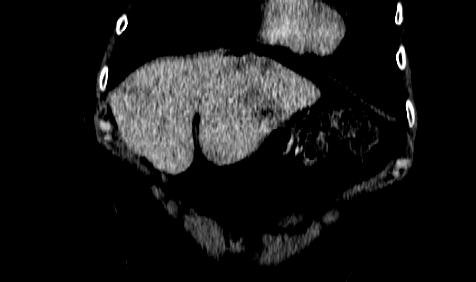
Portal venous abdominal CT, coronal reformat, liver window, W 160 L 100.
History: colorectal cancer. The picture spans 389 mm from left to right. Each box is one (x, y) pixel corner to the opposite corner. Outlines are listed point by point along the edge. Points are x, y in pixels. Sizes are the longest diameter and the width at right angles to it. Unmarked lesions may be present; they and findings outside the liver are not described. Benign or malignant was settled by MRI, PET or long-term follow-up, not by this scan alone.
- Findings: Three marked areas are seen in the liver on this plane. Areas 1 and 2 join outside this plane. (1) 4.4 x 2.9 cm hypoattenuating mass in the left hepatic lobe, outline 250,78 261,83 262,95 257,98 257,103 261,103 264,98 270,98 278,105 282,105 282,117 273,126 260,124 259,121 253,119 251,108 243,104 240,93 243,83 246,81 248,83. (2) Hypoattenuating lesion, 4.0 x 2.1 cm, in the left lobe, subcapsular, within (227, 54) to (274, 75). (3) 1.0 x 0.6 cm hypoattenuating lesion in the liver, with the plane passing through its posterior margin, within (144, 88) to (150, 99).
- Appearance: Area 1 measures about 75 HU relative to about 105 HU in the background liver.
- Impression: Multiple liver lesions, up to 4.4 cm here. All are hypoattenuating to the liver.
- Outcome: All of them were classed as benign on MRI, PET or follow-up.